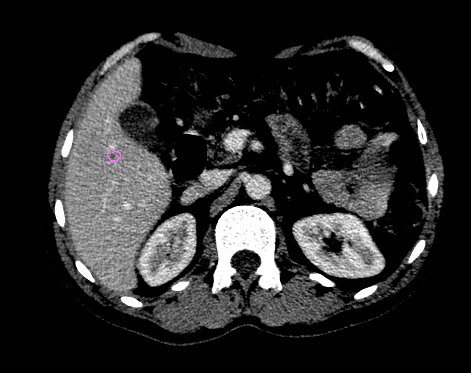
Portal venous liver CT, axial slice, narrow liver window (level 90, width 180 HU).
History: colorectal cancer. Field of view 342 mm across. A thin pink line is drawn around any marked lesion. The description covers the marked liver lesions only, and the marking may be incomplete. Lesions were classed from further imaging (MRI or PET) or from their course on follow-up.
Description: A hypoattenuating lesion is seen in the right hepatic lobe; it measures about 7 by 4 mm on this slice. It is under 1 cm, too small to characterize on CT.
Impression: Hypoattenuating lesion in the right hepatic lobe, 7 mm on this slice.
Outcome: It was classed as benign on MRI, PET or follow-up.